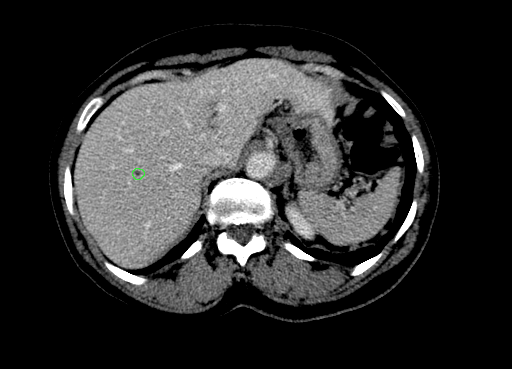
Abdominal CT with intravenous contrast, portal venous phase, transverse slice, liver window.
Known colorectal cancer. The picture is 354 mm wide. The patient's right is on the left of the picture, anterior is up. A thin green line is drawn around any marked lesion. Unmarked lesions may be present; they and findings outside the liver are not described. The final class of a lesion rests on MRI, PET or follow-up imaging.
Findings: This slice shows a hypoattenuating lesion of about 5 mm in the right hepatic lobe. It is under 1 cm, too small to characterize on CT.
IMPRESSION: Hypoattenuating lesion of 5 mm in the right hepatic lobe.
Outcome: On further imaging or long-term follow-up, it proved benign.